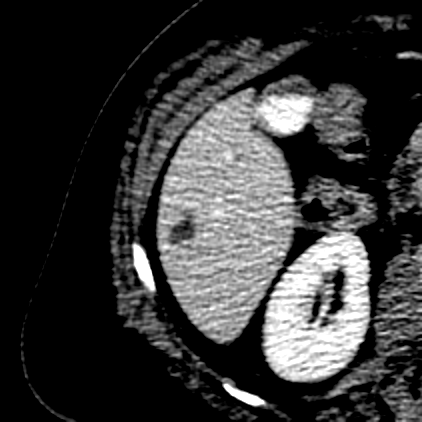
Portal venous liver CT, enlarged axial view, narrow liver window (level 70, width 150 HU).
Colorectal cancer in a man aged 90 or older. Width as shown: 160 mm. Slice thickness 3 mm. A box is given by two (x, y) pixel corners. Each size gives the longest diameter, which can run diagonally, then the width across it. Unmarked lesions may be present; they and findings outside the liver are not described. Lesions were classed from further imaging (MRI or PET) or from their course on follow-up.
Description: This slice shows an oval hypoattenuating focal lesion of about 1.3 x 0.8 cm in the right hepatic lobe. It measures about 25 HU relative to about 95 HU in the background liver. Its margin is well defined. Position: (172, 212)-(195, 243).
IMPRESSION: Oval hypoattenuating focal lesion of 1.3 cm in the right hepatic lobe.
Outcome: MRI, PET or follow-up imaging showed it to be benign.